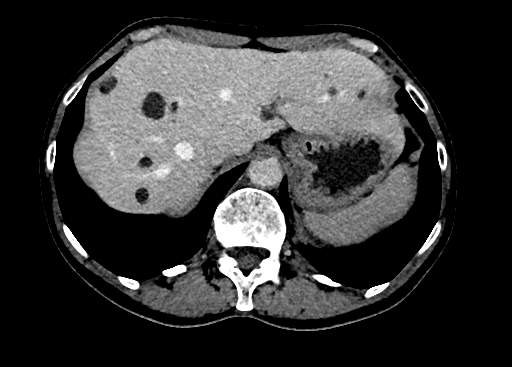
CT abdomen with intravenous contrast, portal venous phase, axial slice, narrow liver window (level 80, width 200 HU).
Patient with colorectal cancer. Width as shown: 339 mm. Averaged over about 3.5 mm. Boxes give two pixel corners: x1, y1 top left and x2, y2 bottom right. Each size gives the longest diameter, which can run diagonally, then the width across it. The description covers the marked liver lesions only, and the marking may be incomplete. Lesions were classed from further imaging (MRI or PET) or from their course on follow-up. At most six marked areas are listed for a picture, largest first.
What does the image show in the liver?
Seven focal liver lesions are marked on this slice. (1) 16 by 15 mm round markedly hypoattenuating lesion in the liver, within x1=143 y1=94 x2=165 y2=117. (2) Hypoattenuating lesion, 13 by 10 mm, about 25 HU, in the right liver lobe, anteriorly, within x1=99 y1=77 x2=116 y2=93. (3) Markedly hypoattenuating focal lesion, 11 by 9 mm, about 0 HU, in the right lobe, posteriorly, within x1=136 y1=188 x2=149 y2=203. (4) Hypoattenuating focal lesion, 9 mm, in the right hepatic lobe, within x1=138 y1=157 x2=151 y2=168. (5) 8 mm hypoattenuating lesion in the left hepatic lobe, within x1=357 y1=89 x2=367 y2=100. (6) 8 by 6 mm hypoattenuating focal lesion in the liver, within x1=262 y1=111 x2=273 y2=120. Lesion 5 is too small to characterize on this CT alone.
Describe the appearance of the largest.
Lesion 1 has about 95 HU lower attenuation than the background liver (10 versus 105 HU). Its margin is well defined.
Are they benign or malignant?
All of them proved benign.